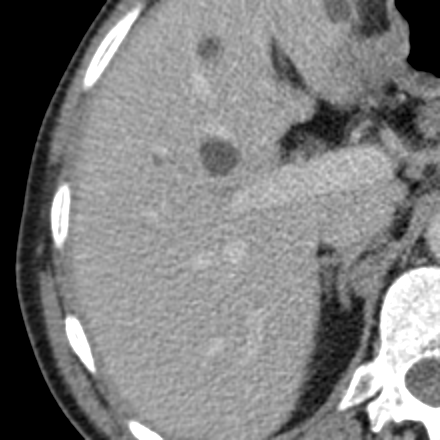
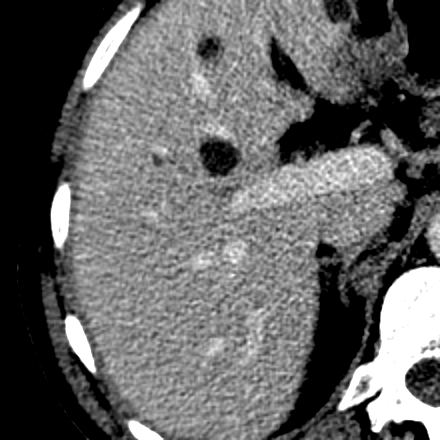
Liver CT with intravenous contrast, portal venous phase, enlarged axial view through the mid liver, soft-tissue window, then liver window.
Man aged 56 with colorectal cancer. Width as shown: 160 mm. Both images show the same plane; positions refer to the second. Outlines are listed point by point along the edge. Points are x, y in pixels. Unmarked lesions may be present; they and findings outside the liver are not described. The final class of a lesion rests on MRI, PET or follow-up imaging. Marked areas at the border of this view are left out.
This slice shows at least three marked liver lesions. (1) 1.5 x 1.3 cm round markedly hypoattenuating lesion in the right hepatic lobe, outline 210,138 225,140 237,150 239,161 229,175 212,175 208,171 204,156 200,155 200,146. (2) Hypoattenuating focal lesion, 0.8 cm, in the right hepatic lobe, anteriorly, outline 210,38 219,42 221,51 215,59 204,59 200,55 200,44. (3) Hypoattenuating lesion, 0.7 x 0.5 cm, in the right lobe, outline 154,148 163,156 157,167 150,165 150,152. Lesion 3 is under 1 cm, too small to characterize on CT. Lesion 1's attenuation is about 5 HU; the background liver is about 95 HU. It is well defined. All of them were classed as benign.